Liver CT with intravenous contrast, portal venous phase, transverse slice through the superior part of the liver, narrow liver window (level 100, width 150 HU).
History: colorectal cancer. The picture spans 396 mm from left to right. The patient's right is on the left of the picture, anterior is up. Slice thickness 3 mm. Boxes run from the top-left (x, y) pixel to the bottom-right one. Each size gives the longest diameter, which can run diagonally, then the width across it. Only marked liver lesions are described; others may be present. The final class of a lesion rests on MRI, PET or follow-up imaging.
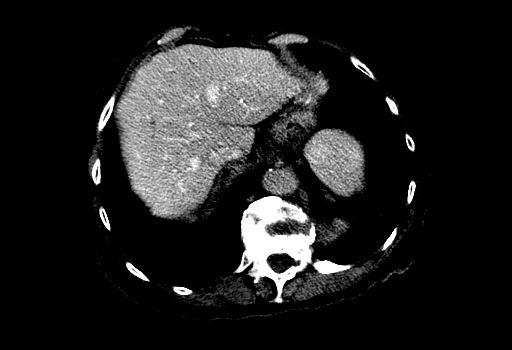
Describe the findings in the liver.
A hypoattenuating lesion is seen in the right hepatic lobe; it measures about 0.6 x 0.3 cm on this slice.
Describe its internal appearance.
It is too small to characterize.
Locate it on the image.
Position: (149, 120) to (155, 124).
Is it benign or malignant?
On further imaging or long-term follow-up, it proved benign.